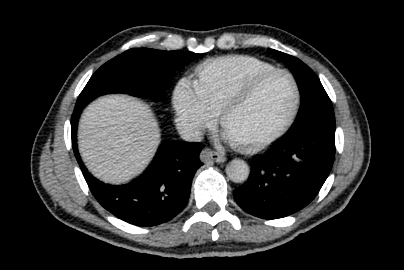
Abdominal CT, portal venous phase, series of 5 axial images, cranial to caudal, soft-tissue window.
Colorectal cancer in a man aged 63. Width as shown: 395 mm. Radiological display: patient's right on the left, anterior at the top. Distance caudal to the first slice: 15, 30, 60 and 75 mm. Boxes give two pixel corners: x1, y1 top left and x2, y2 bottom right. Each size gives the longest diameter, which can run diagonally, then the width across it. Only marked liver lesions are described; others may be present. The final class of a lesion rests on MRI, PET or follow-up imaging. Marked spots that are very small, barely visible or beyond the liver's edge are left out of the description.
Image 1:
No liver lesion was outlined on this slice.
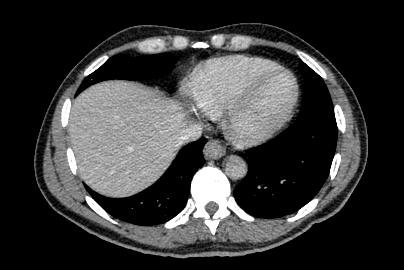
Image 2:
No liver lesion was outlined on this slice.
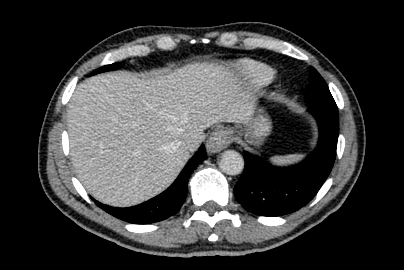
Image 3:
No focal liver lesion is marked on this slice.
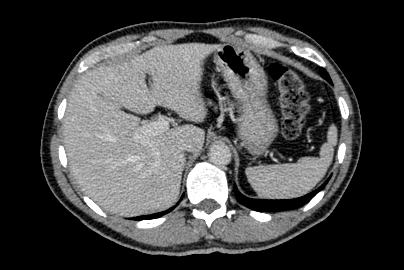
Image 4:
No focal lesion was marked in the liver shown.
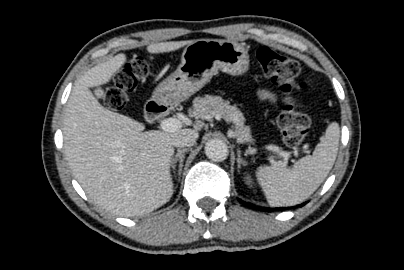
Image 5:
No focal lesion was marked in the liver shown.
Summary: No focal liver lesion, benign or malignant, was marked in this scan.